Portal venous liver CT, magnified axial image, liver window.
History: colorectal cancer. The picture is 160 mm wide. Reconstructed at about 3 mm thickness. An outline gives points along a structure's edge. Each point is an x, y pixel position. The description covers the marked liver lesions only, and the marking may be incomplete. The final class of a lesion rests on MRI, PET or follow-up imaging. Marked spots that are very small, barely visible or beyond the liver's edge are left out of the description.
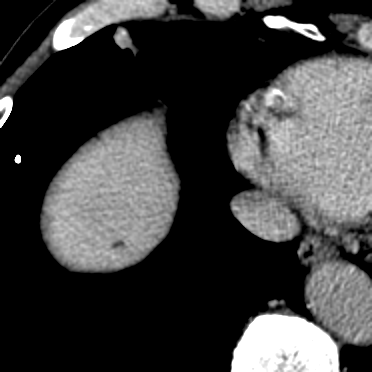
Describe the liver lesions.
There is a hypoattenuating lesion in the right liver lobe, measuring about 0.7 cm.
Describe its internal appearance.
It is under 1 cm, too small to characterize on CT.
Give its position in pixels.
Its outline runs through (116, 238) (123, 238) (123, 253) (116, 253) (112, 249) (112, 242).
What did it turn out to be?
It was classed as benign on MRI, PET or follow-up.